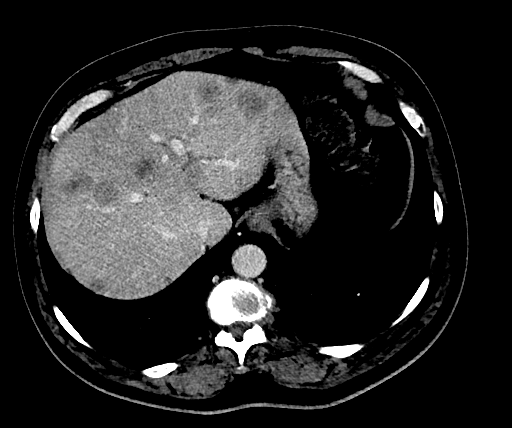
Portal venous CT of the liver, axial image, liver window, W 150 L 70.
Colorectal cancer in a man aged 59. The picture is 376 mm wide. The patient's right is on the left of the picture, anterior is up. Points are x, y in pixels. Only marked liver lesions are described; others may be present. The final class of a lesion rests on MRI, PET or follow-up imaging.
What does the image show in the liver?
Five marked liver lesions are seen on this slice.
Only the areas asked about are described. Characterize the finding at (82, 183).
Ovoid mildly hypoattenuating lesion in the right lobe, about 2.3 x 1.4 cm. Its attenuation is about 60 HU; the background liver is about 80 HU. It proved malignant.
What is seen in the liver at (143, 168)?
Ovoid hypoattenuating focal lesion in the liver, about 1.5 x 1.1 cm. It has about 30 HU lower attenuation than the background liver (45 versus 75 HU). It proved malignant.
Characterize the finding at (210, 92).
Mildly hypoattenuating lesion in the left hepatic lobe, about 1.6 x 1.4 cm. Its attenuation is about 60 HU; the background liver is about 80 HU. It proved malignant.